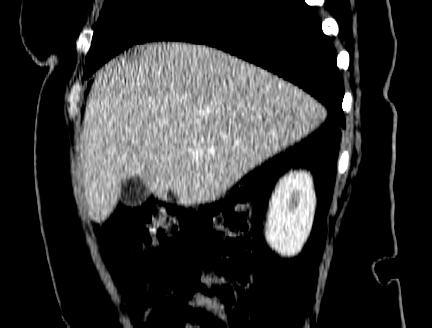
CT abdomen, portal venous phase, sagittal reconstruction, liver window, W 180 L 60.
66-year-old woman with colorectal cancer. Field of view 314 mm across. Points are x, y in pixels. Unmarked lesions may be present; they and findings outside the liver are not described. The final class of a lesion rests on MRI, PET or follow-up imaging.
FINDINGS: There is a markedly hypoattenuating lesion in the right hepatic lobe, subcapsular, measuring about 11 x 7 mm. It has about 80 HU lower attenuation than the background liver (10 versus 90 HU). It is well defined. Location on the image: (172, 196).
IMPRESSION: Markedly hypoattenuating lesion in the right hepatic lobe, 11 mm on this plane.
Outcome: On further imaging or long-term follow-up, it proved benign.